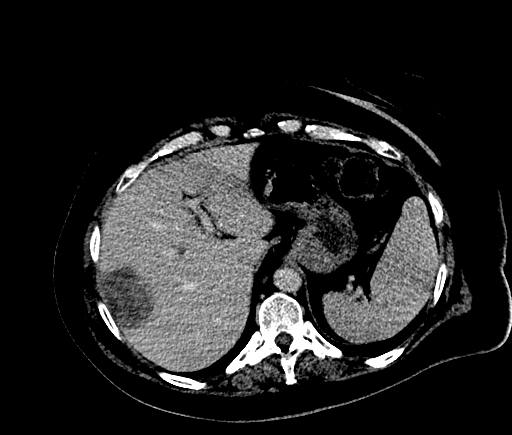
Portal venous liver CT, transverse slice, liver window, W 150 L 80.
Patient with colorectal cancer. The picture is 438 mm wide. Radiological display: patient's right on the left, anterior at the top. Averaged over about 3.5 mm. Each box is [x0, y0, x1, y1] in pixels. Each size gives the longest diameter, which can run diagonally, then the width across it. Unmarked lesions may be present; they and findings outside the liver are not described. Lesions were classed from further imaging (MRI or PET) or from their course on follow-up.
- Findings: Hypoattenuating lesion in the right hepatic lobe, about 54 by 42 mm.
- Appearance: Its attenuation is about 50 HU; the background liver is about 90 HU.
- Position: [103, 267, 154, 328].
- Impression: Hypoattenuating lesion in the right hepatic lobe, 54 mm on this slice.
- Outcome: On further imaging or long-term follow-up, it proved benign.